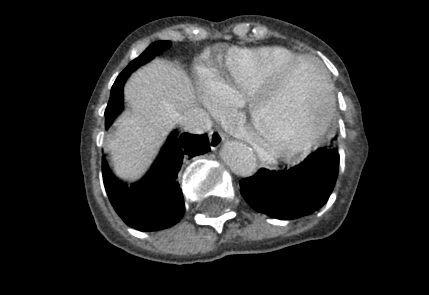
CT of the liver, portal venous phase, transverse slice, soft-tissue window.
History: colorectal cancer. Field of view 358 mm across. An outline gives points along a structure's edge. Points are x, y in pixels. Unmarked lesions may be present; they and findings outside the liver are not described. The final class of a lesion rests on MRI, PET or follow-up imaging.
An oval hypoattenuating focal lesion is seen in the right liver lobe, subcapsular; it measures about 10 by 7 mm on this slice. This is a slice through the superior margin of the lesion. It has about 50 HU lower attenuation than the background liver (50 versus 100 HU). Outline: (129, 175) (135, 175) (138, 179) (134, 182) (130, 182) (126, 179) (126, 177). It was classed as malignant.